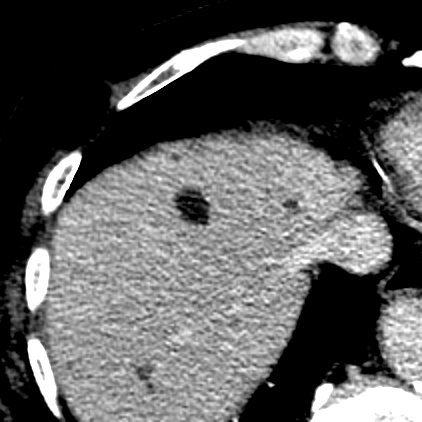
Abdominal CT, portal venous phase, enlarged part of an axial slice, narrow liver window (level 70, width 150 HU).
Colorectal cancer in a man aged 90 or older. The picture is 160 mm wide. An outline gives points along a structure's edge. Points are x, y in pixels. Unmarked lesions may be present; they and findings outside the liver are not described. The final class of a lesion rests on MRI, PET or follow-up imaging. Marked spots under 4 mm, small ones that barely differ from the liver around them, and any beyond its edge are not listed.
At least three marked liver lesions are seen on this slice. (1) Markedly hypoattenuating lesion, 18 x 13 mm, in the right hepatic lobe, outline (184, 186) (199, 188) (205, 199) (211, 202) (211, 217) (207, 227) (184, 223) (178, 217) (180, 212) (172, 207) (174, 192) (179, 192). (2) 16 x 8 mm hypoattenuating lesion in the right lobe, posteriorly, about 45 HU, outline (130, 362) (149, 362) (155, 366) (151, 374) (151, 381) (157, 390) (155, 395) (144, 393) (144, 382) (132, 373) (134, 368) (128, 365). (3) 7 mm hypoattenuating focal lesion in the liver, outline (290, 198) (297, 198) (299, 205) (303, 206) (297, 213) (288, 213) (284, 209) (284, 204). Lesion 3 is too small to characterize. Lesion 1 measures about 5 HU relative to about 90 HU in the background liver. It is well circumscribed. MRI, PET or follow-up imaging showed all of them to be benign.